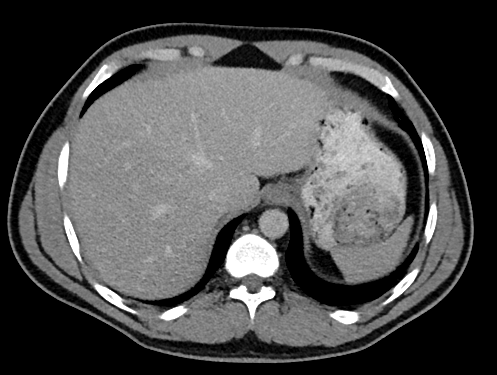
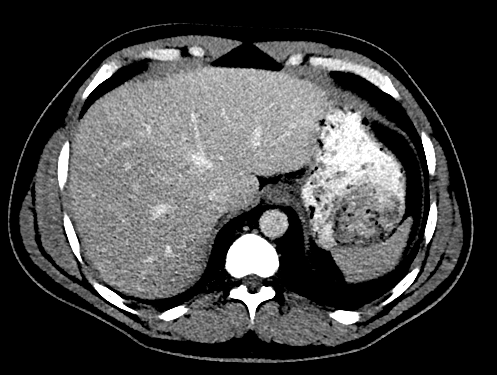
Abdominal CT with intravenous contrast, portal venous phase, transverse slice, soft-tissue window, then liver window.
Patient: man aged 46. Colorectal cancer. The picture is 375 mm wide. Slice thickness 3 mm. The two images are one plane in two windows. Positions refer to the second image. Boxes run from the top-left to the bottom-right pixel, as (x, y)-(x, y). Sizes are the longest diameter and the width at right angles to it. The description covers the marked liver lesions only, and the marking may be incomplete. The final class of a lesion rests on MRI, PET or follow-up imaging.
Liver: A mildly hypoattenuating focal lesion is seen in the liver; it measures about 11 x 6 mm on this slice. It lies within (178, 165)-(189, 174).
Impression: Mildly hypoattenuating focal lesion of 11 mm in the liver.
Final classification: It proved benign.